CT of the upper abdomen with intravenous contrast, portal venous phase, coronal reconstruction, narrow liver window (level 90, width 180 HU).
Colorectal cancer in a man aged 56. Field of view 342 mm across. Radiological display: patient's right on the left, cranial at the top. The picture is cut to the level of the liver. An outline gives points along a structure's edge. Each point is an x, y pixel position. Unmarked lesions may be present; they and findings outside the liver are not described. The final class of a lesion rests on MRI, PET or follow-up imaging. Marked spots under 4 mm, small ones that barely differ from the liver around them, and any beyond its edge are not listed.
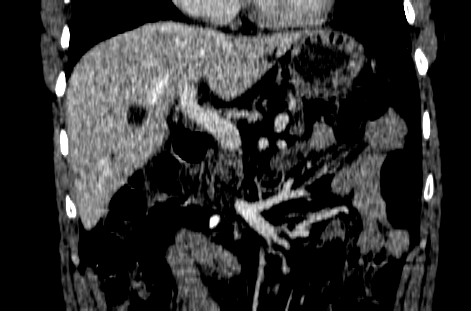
Liver: This plane shows at least two marked liver lesions. (1) 17 by 15 mm rounded markedly hypoattenuating lesion in the right liver lobe, outline (130, 105) (144, 105) (146, 110) (146, 117) (141, 126) (133, 126) (131, 121) (127, 120) (127, 110) (129, 109). (2) 8 by 6 mm hypoattenuating focal lesion in the right lobe, outline (110, 151) (117, 151) (117, 153) (114, 154) (115, 159) (109, 159). Lesion 2 is under 1 cm, too small to characterize on CT. Lesion 1 measures about 5 HU relative to about 95 HU in the background liver. Its margin is well defined.
Summary: Multiple liver lesions in the right lobe, up to 17 mm here.
Outcome: MRI, PET or follow-up imaging showed both to be benign.